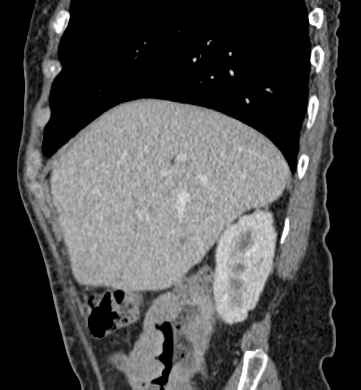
Portal venous CT of the liver, sagittal reconstruction, soft-tissue window.
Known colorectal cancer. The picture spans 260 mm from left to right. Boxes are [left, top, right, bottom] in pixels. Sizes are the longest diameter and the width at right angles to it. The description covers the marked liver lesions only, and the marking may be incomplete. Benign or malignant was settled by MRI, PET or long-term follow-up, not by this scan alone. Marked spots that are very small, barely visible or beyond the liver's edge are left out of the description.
- Findings: No focal lesion was marked in the liver shown. The liver measures about 105 HU.